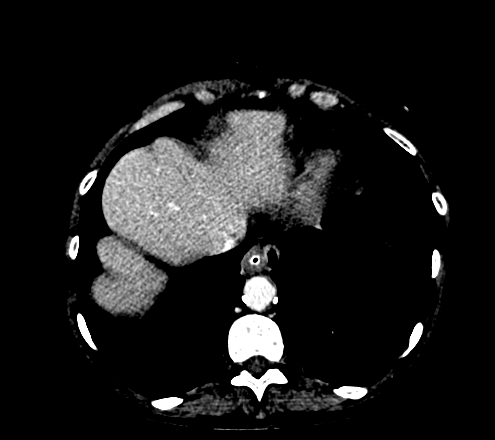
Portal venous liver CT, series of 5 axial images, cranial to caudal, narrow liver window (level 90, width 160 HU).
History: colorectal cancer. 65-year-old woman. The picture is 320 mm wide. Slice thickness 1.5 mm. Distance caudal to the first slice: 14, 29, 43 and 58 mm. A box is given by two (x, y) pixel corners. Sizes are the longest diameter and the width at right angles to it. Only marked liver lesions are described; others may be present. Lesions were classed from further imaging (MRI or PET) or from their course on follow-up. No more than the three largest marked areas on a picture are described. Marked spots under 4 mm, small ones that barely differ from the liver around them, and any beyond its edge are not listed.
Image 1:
No liver lesion is outlined on this slice. Liver attenuation is about 115 HU.
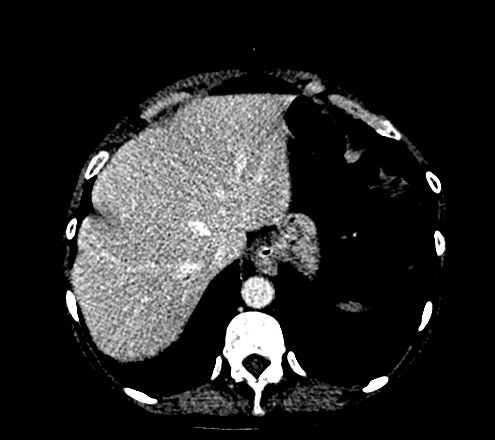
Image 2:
No liver lesion is outlined on this slice. Liver attenuation is about 110 HU.
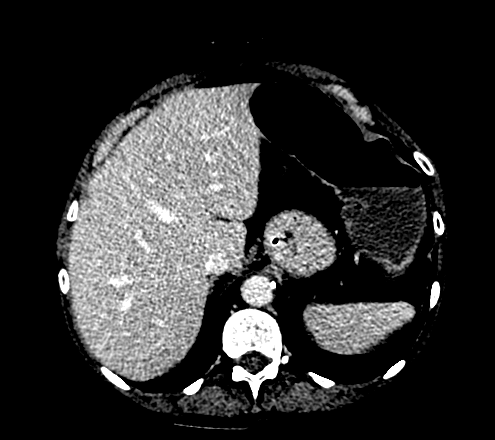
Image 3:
No liver lesion is outlined on this slice. Liver attenuation is about 120 HU.
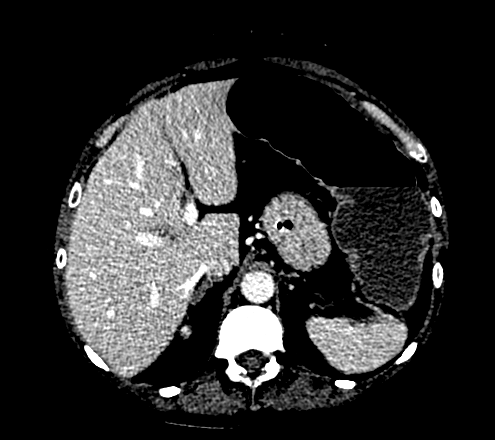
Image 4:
No liver lesion is outlined on this slice. Liver attenuation is about 115 HU.
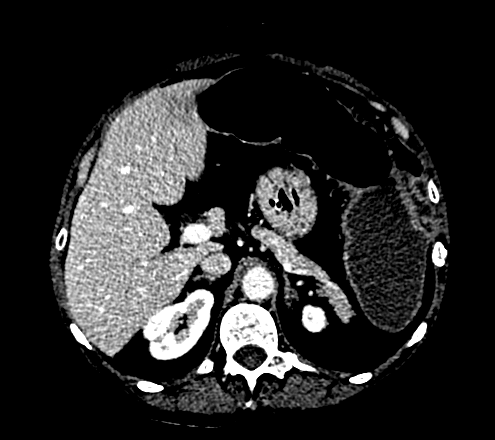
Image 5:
No focal liver lesion is marked on this slice. The liver measures about 115 HU.
Conclusion: No liver lesion was marked on any slice.